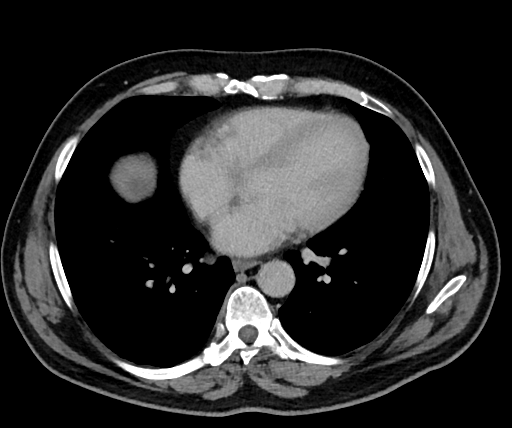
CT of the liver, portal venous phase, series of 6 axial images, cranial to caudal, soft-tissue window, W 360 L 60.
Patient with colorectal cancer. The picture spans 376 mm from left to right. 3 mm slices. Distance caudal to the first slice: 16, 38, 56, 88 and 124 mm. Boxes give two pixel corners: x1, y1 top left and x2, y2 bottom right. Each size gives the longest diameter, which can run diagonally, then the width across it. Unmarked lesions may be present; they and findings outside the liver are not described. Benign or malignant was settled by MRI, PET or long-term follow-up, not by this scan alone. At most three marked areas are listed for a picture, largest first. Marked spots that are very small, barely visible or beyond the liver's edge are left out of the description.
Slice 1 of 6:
A hypoattenuating focal lesion is seen in the right liver lobe; it measures about 1.4 x 1.1 cm on this slice. It measures about 25 HU relative to about 50 HU in the adjacent liver. Location on the image: x1=131 y1=178 x2=146 y2=193. It proved malignant.
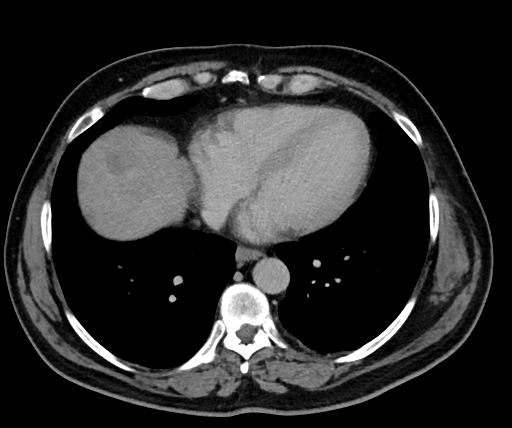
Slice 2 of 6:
This slice shows a rounded mildly hypoattenuating focal lesion of about 1.7 x 1.6 cm in the right liver lobe. Its attenuation is about 50 HU; the background liver is about 70 HU. Location on the image: x1=108 y1=154 x2=130 y2=175. It was classed as malignant.
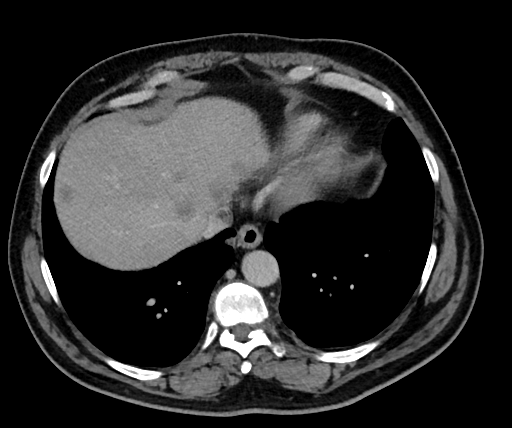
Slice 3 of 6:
Five marked liver lesions are seen on this slice. (1) Hypoattenuating lesion, 1.6 x 1.5 cm, in the left liver lobe, within x1=206 y1=181 x2=229 y2=201. (2) 1.4 x 1.3 cm round hypoattenuating lesion in the liver, about 50 HU, with the slice passing through its superior margin, within x1=177 y1=200 x2=194 y2=219. (3) Hypoattenuating lesion, 1.5 x 1.1 cm, about 55 HU, in the right hepatic lobe, within x1=60 y1=183 x2=76 y2=202. Lesion 1 has about 20 HU lower attenuation than the background liver (55 versus 75 HU). All of them were classed as malignant.
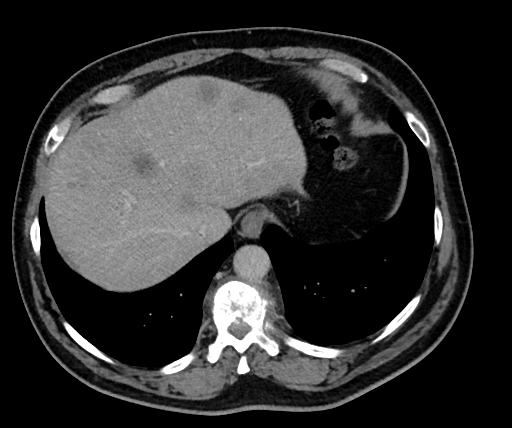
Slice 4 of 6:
This slice shows at least five marked liver lesions. (1) 2.1 x 1.7 cm hypoattenuating lesion in the liver, within x1=133 y1=149 x2=158 y2=177. (2) Ovoid hypoattenuating lesion, 2.0 x 1.4 cm, about 55 HU, in the left liver lobe, within x1=201 y1=79 x2=221 y2=105. (3) Hypoattenuating lesion, 1.5 x 1.0 cm, about 60 HU, in the liver, with the slice passing through its inferior margin, within x1=182 y1=194 x2=197 y2=212. Lesion 1 measures about 40 HU relative to about 75 HU in the background liver. All of them were classed as malignant.
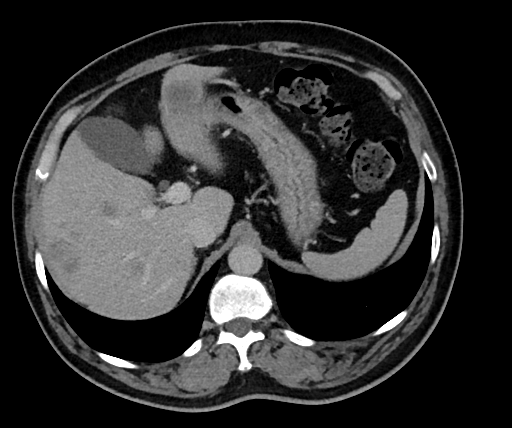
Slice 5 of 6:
This slice shows at least five marked liver lesions. (1) 2.5 x 2.5 cm rounded hypoattenuating focal lesion in the liver, within x1=168 y1=81 x2=199 y2=112. (2) 3.0 x 2.1 cm mildly hypoattenuating lesion in the right liver lobe, posteriorly, about 60 HU, within x1=48 y1=237 x2=80 y2=272. (3) Ovoid hypoattenuating lesion, 1.3 x 1.0 cm, about 55 HU, in the right lobe, within x1=104 y1=201 x2=118 y2=217. Lesion 1 measures about 40 HU relative to about 65 HU in the adjacent liver. All of them were classed as malignant.
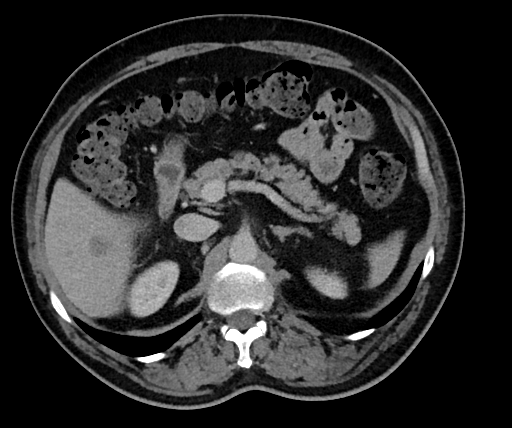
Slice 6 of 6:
This slice shows two marked liver lesions. (1) 1.8 x 1.6 cm round hypoattenuating focal lesion in the right hepatic lobe, within x1=89 y1=235 x2=113 y2=256. (2) Hypoattenuating lesion, 0.7 x 0.5 cm, in the right hepatic lobe, posteriorly, within x1=66 y1=249 x2=73 y2=257. Lesion 2 is under 1 cm, too small to characterize on CT. Lesion 1's attenuation is about 50 HU; the background liver is about 80 HU. Both were classed as malignant.
IMPRESSION: More than 15 liver lesions are marked in the scan in both lobes. Over all slices, the largest by volume is 2.9 x 6.0 x 4.8 cm in extent (transverse x anteroposterior x craniocaudal), about 14 mL.
Outcome: Both malignant and benign lesions are among them.